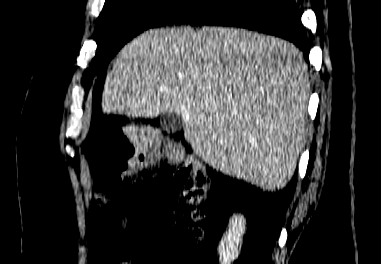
CT of the liver, portal venous phase, sagittal reformat, narrow liver window (level 60, width 150 HU).
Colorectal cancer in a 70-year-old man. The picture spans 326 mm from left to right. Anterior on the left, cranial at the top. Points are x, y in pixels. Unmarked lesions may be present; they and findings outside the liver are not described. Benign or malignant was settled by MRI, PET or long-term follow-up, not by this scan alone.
Description: A hypoattenuating lesion is seen in the right liver lobe, near the hepatic dome, subcapsular; it measures about 10 x 4 mm on this plane. This is a plane through the right margin of the lesion. It lies at (193, 27).
Summary: Hypoattenuating lesion in the right liver lobe, up to 10 mm here.
Outcome: On further imaging or long-term follow-up, it proved benign.